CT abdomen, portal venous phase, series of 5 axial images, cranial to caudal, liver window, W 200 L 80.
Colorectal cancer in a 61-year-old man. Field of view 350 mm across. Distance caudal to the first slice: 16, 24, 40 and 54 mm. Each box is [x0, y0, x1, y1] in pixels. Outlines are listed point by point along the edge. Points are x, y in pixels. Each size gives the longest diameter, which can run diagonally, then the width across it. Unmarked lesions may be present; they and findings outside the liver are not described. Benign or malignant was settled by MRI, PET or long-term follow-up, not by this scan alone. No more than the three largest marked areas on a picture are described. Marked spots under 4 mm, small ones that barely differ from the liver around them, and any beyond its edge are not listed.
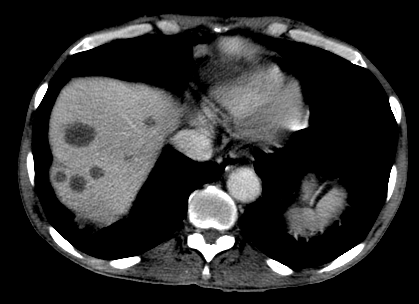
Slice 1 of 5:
Five marked liver lesions are seen on this slice. (1) Hypoattenuating lesion, 28 by 23 mm, in the right hepatic lobe, within [63, 121, 95, 147]. (2) 13 by 13 mm hypoattenuating lesion in the right liver lobe, about 30 HU, within [70, 177, 84, 191]. (3) 13 by 11 mm hypoattenuating lesion in the right hepatic lobe, about 40 HU, within [89, 166, 104, 178]. Lesion 1's attenuation is about 30 HU; the background liver is about 90 HU. It is well defined. All of them proved malignant.
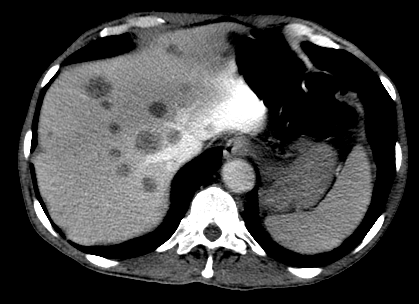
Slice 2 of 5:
11 marked areas are seen in the liver on this slice. Some of them are parts of one outlined lesion. (1) 31 by 23 mm hypoattenuating mass in the right liver lobe, within [85, 77, 112, 109]. (2) 21 by 19 mm round hypoattenuating focal lesion in the liver, about 60 HU, within [135, 132, 158, 154]. (3) 14 by 14 mm rounded hypoattenuating focal lesion in the liver, about 30 HU, within [150, 102, 167, 118]. Area 1 measures about 45 HU relative to about 90 HU in the background liver. Those listed were classed as malignant.
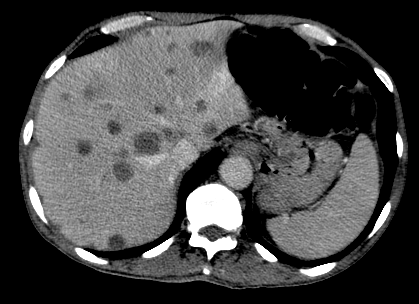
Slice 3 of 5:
This slice shows many marked lesions scattered through the liver. (1) Rounded hypoattenuating lesion, 25 by 23 mm, in the liver, within [132, 132, 160, 156]. (2) Ovoid heterogeneous lesion, 28 by 18 mm, mostly 40 to 70 HU, in the right liver lobe, within [113, 149, 133, 181]. (3) 22 by 14 mm oval hypoattenuating lesion in the left hepatic lobe, about 50 HU, within [190, 40, 215, 57]. Lesion 1 measures about 45 HU relative to about 90 HU in the background liver. Those listed proved to be malignant.
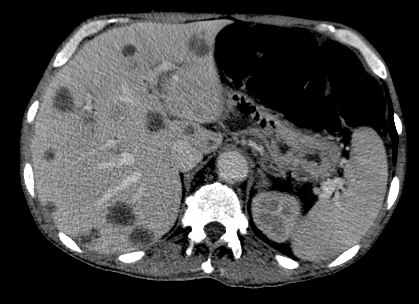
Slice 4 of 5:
This slice shows at least 11 marked liver lesions. (1) Irregular hypoattenuating mass, 48 by 24 mm, in the right hepatic lobe, outline 117,202 122,202 129,206 135,216 134,225 136,227 143,227 151,231 153,235 153,242 150,246 140,248 131,244 130,233 134,229 132,225 118,226 107,221 108,208. (2) 22 by 18 mm hypoattenuating lesion in the right hepatic lobe, about 40 HU, within [53, 88, 75, 112]. (3) Round hypoattenuating focal lesion, 19 by 17 mm, about 35 HU, in the liver, within [146, 112, 165, 133]. Lesion 1 measures about 30 HU relative to about 90 HU in the background liver. All of them proved to be malignant.
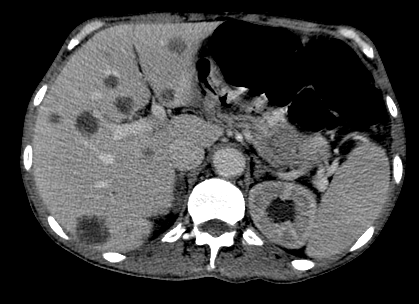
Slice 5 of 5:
This slice shows eight marked liver lesions. (1) 30 by 28 mm rounded hypoattenuating focal lesion in the right hepatic lobe, within [76, 216, 109, 246]. (2) 20 by 18 mm rounded hypoattenuating lesion in the right lobe, about 30 HU, within [76, 112, 98, 134]. (3) Rounded hypoattenuating lesion, 16 by 14 mm, about 55 HU, in the left liver lobe, within [168, 37, 186, 54]. Lesion 1's attenuation is about 30 HU; the background liver is about 85 HU. All of them were classed as malignant.
Conclusion: More than 15 liver lesions are marked in the scan in both lobes. The largest has a longest axial diameter of 50 mm over all slices and a craniocaudal extent of 32 mm; its volume is about 14 mL.
Outcome: Both malignant and benign lesions are among them.